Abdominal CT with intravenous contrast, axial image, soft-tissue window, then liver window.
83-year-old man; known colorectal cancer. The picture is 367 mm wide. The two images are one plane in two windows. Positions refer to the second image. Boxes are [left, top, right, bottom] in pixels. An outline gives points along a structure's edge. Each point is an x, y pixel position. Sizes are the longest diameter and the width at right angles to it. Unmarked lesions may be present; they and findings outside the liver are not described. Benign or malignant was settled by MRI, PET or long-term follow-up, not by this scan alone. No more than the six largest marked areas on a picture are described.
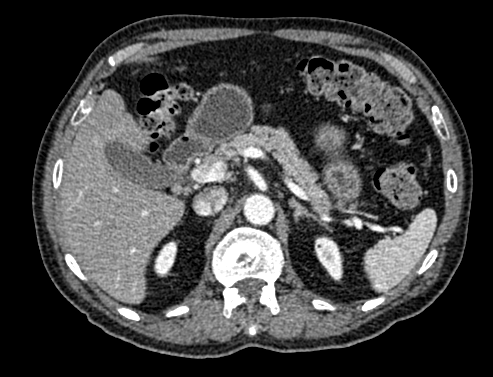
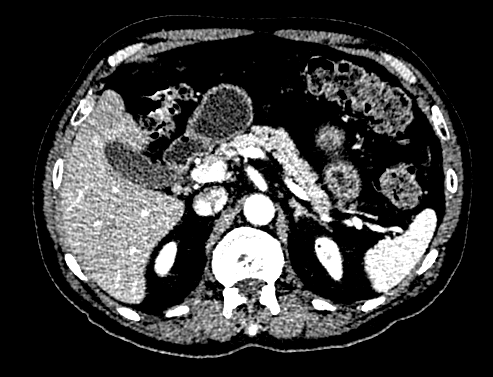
No liver lesion is outlined on this slice. Liver attenuation is about 85 HU.